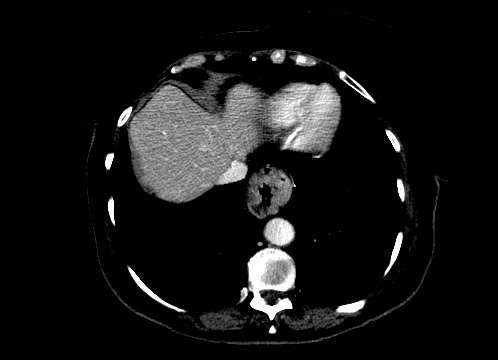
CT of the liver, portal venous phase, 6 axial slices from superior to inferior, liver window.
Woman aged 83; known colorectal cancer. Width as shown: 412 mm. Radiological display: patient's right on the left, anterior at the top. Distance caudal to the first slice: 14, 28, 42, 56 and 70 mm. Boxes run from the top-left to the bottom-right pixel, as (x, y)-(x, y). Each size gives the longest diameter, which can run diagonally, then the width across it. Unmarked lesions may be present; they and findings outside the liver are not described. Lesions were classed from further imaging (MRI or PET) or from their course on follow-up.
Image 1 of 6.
No liver lesion was outlined on this slice. Liver attenuation is about 105 HU.
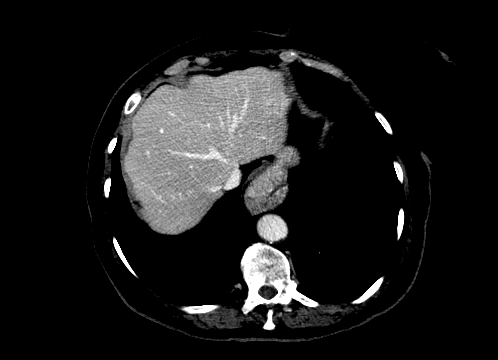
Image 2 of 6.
No focal liver lesion is marked on this slice. Liver attenuation is about 120 HU.
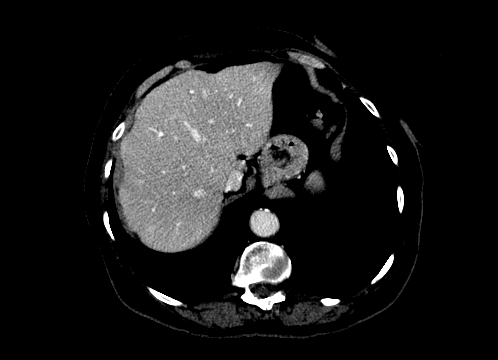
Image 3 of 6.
No focal liver lesion is marked on this slice. Liver attenuation is about 115 HU.
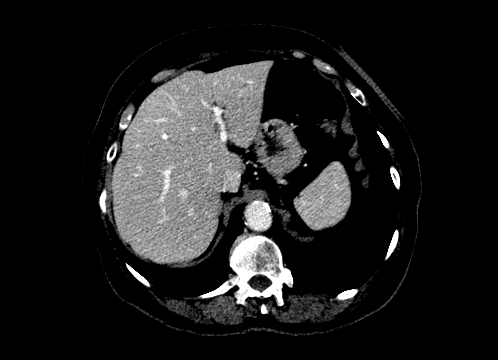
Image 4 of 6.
No liver lesion is outlined on this slice. Liver attenuation is about 115 HU.
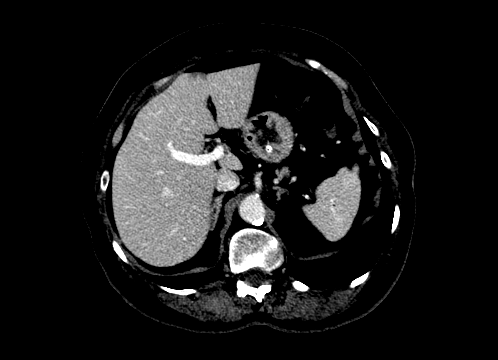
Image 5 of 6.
No focal lesion was marked in the liver shown. The liver measures about 120 HU.
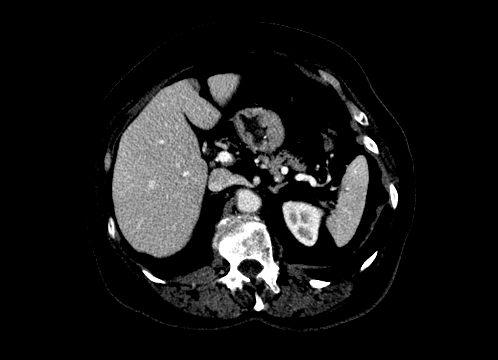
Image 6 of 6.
Ovoid hypoattenuating lesion in the left hepatic lobe, subcapsular, about 12 by 6 mm. It measures about 80 HU relative to about 115 HU in the background liver. Its bounding box is (188, 78)-(198, 89).
Summary: The scan shows one marked liver lesion in the left lobe. Over all its slices, it spans 10 mm transverse, 12 mm anteroposterior and 6 mm craniocaudal, volume about 0.22 mL.
Outcome: It was classed as benign on MRI, PET or follow-up.